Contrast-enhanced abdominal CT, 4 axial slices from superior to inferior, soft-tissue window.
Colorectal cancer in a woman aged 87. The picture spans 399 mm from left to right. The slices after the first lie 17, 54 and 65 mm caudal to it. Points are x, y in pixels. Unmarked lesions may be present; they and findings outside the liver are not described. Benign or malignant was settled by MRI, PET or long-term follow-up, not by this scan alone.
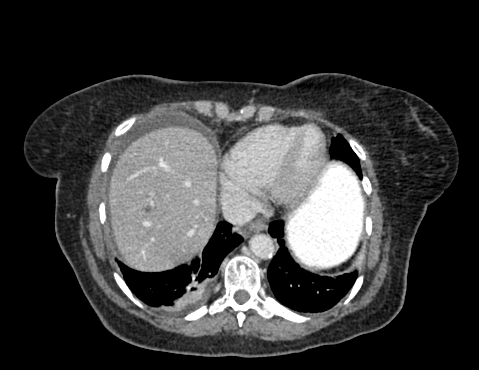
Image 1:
A hypoattenuating lesion is seen in the right hepatic lobe; it measures about 9 mm on this slice. Position: (147, 208).
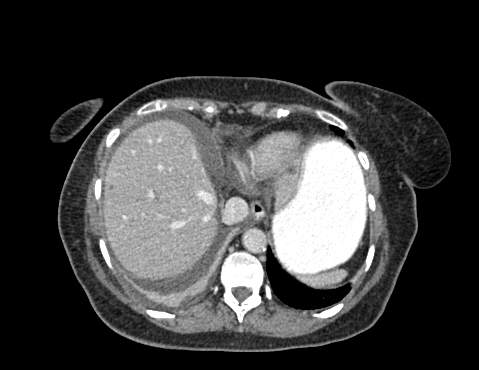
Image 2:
This slice shows a hypoattenuating lesion of about 6 x 4 mm in the right lobe. It is too small to characterize. Position: (111, 185).
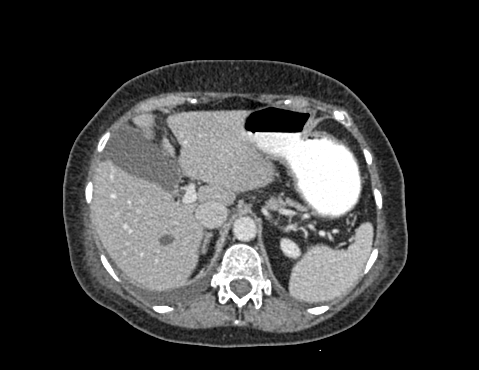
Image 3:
An ovoid hypoattenuating lesion is seen in the right liver lobe, in its inferior part, posteriorly; it measures about 16 x 12 mm on this slice. Its attenuation is about 15 HU; the background liver is about 100 HU. Its margin is well defined.
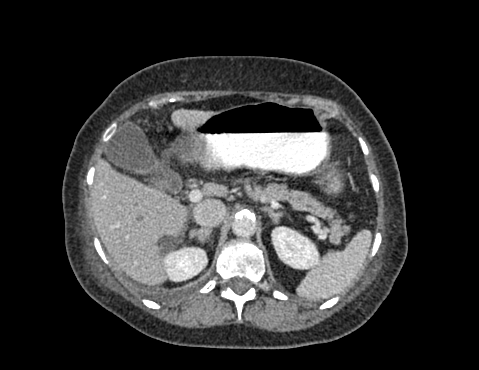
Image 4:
Two marked liver lesions are seen on this slice. (1) 20 x 17 mm hypoattenuating lesion in the right hepatic lobe, in its inferior part, posteriorly, at (166, 243). (2) Hypoattenuating lesion, 9 mm, in the right liver lobe, in its inferior part, at (140, 217). Lesion 1's attenuation is about 15 HU; the background liver is about 95 HU. It is well defined.
IMPRESSION: Four marked liver lesions are seen on these slices in the right lobe. Over all its slices, the largest spans 22 mm transverse, 22 mm anteroposterior and 14 mm craniocaudal, volume about 2.7 mL.
Outcome: On further imaging or long-term follow-up, all of them proved benign.